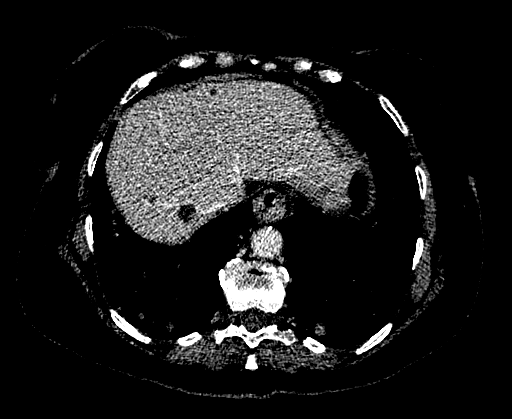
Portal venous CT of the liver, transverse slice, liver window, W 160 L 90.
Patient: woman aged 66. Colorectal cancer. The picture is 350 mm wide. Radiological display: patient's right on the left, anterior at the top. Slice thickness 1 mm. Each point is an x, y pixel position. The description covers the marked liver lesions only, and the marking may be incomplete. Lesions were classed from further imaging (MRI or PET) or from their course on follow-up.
Findings: This slice shows three marked liver lesions. (1) Markedly hypoattenuating lesion, 13 x 11 mm, in the right liver lobe, at (187, 211). (2) 7 mm hypoattenuating lesion in the right lobe, at (153, 199). (3) 6 mm hypoattenuating lesion in the liver, at (212, 91). Lesions 2 and 3 are too small to characterize. Lesion 1 has about 90 HU lower attenuation than the background liver (5 versus 95 HU). Its margin is well defined.
IMPRESSION: Multiple liver lesions, up to 13 mm here. All are hypoattenuating to the liver.
Final classification: All of them were benign.